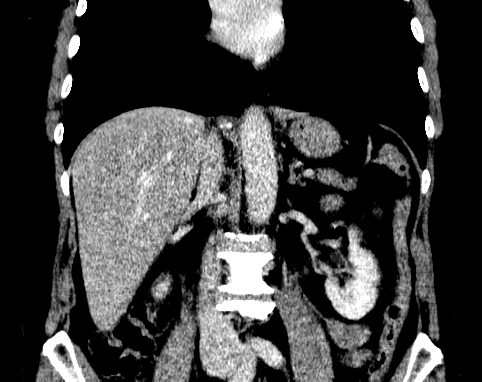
Abdominal CT with intravenous contrast, coronal reformatted image, liver window, W 150 L 60.
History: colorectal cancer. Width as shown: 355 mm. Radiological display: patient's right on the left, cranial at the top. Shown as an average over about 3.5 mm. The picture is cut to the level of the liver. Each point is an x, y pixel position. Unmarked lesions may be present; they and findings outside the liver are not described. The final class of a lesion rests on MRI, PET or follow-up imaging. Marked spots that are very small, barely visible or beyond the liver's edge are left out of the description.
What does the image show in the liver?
No liver lesion was outlined on this plane.